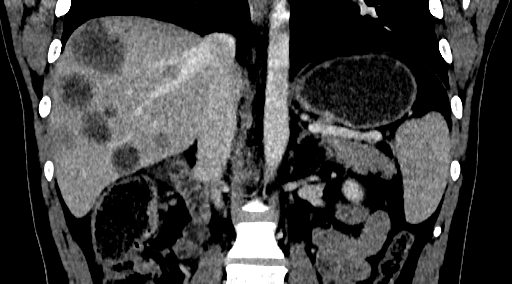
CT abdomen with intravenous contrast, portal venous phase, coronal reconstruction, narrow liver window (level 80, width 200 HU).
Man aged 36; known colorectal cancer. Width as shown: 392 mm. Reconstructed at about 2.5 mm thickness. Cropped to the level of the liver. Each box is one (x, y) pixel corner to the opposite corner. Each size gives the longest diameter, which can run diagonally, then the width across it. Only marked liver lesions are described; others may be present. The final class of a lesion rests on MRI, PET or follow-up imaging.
Liver: Six marked areas are seen in the liver on this plane. Some of them join outside this plane. (1) Hypoattenuating lesion, 47 by 39 mm, in the right lobe, subcapsular, within (68, 17) to (124, 73). (2) 31 by 29 mm hypoattenuating lesion in the right lobe, within (59, 72) to (93, 109). (3) 31 by 25 mm hypoattenuating lesion in the right hepatic lobe, within (83, 105) to (115, 142). (4) 22 by 20 mm round hypoattenuating lesion in the right liver lobe, within (113, 144) to (139, 171). (5) 21 by 18 mm round mildly hypoattenuating lesion in the right liver lobe, within (51, 127) to (74, 153). (6) Hypoattenuating lesion, 12 by 10 mm, in the right lobe, within (155, 133) to (168, 148). Area 1 measures about 35 HU relative to about 85 HU in the background liver.
IMPRESSION: Multiple liver lesions in the right lobe, up to 47 mm here. All are hypoattenuating to the liver.
Outcome: All of them were malignant.